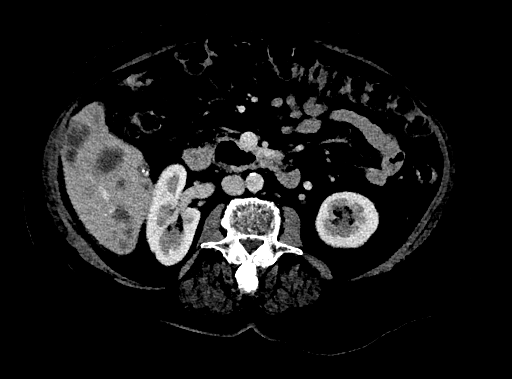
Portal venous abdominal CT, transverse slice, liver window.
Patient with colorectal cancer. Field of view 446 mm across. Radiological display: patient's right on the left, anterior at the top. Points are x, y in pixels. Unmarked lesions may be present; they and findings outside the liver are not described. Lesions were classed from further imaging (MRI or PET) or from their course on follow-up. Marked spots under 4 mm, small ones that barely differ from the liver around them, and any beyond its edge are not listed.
Liver: This slice shows at least five marked liver lesions. (1) Hypoattenuating mass lesion, 38 by 18 mm, in the right liver lobe, at (78, 134). (2) 30 by 23 mm hypoattenuating mass in the right liver lobe, about 35 HU, at (109, 161). (3) 30 by 16 mm heterogeneous focal lesion in the right lobe, mostly 35 to 55 HU, at (121, 215). (4) Hypoattenuating lesion, 10 by 8 mm, in the right lobe, at (121, 184). (5) Hypoattenuating focal lesion, 10 by 7 mm, in the right liver lobe, at (123, 245). Lesion 1 has about 40 HU lower attenuation than the background liver (35 versus 75 HU).
IMPRESSION: Multiple liver lesions in the right lobe, up to 38 mm here.
Outcome: All of them were classed as malignant on MRI, PET or follow-up.